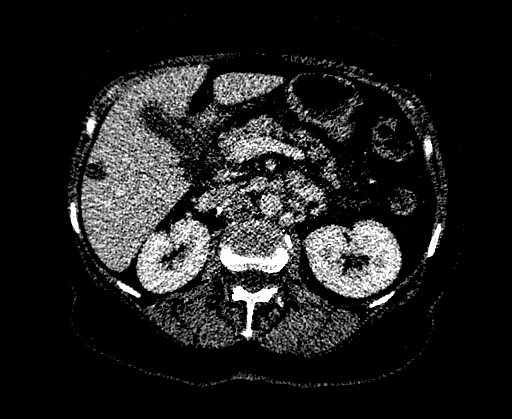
Portal venous CT of the liver, three planes through one lesion, liver window.
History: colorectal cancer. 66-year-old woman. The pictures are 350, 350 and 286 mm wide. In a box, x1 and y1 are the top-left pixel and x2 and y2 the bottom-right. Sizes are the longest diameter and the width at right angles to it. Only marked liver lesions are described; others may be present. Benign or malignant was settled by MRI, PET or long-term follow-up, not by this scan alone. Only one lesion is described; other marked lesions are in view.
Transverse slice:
Round hypoattenuating focal lesion in the right liver lobe, inferiorly, subcapsular, about 17 x 15 mm. It has about 85 HU lower attenuation than the background liver (15 versus 100 HU). It is well circumscribed. Position: x1=85 y1=159 x2=110 y2=180.
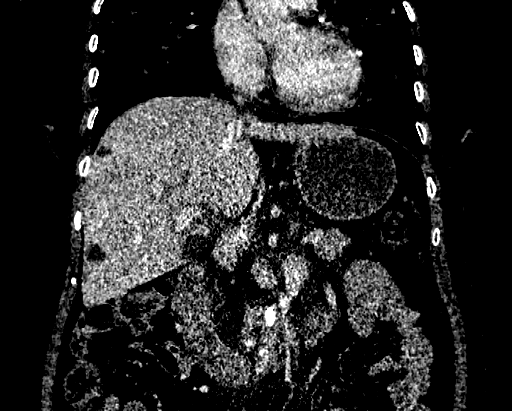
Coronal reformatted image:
15 x 12 mm. Location on the image: x1=87 y1=244 x2=106 y2=262.
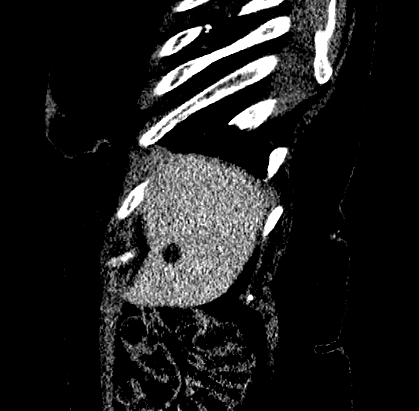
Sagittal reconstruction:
15 x 13 mm. It lies within x1=161 y1=243 x2=180 y2=262.
IMPRESSION: Over all its slices, the lesion spans 18 mm transverse, 16 mm anteroposterior and 14 mm craniocaudal, volume about 1.6 mL.
Final classification: Benign.